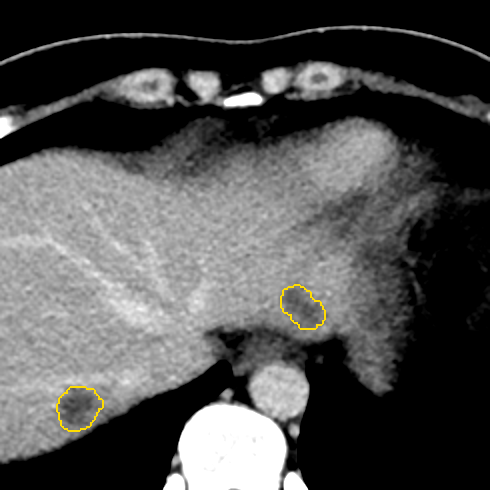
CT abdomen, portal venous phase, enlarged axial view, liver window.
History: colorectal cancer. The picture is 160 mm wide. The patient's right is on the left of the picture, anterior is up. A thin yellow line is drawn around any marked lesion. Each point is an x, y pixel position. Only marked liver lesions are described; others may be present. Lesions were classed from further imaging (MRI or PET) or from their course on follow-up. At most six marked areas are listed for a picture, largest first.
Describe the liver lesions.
This slice shows two marked liver lesions. (1) Hypoattenuating focal lesion, 15 x 13 mm, in the right lobe, at (77, 409). (2) Hypoattenuating focal lesion, 16 x 10 mm, in the liver, at (296, 301).
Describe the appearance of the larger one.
Lesion 1 has about 55 HU lower attenuation than the background liver (50 versus 105 HU).
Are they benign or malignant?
MRI, PET or follow-up imaging showed both to be benign.